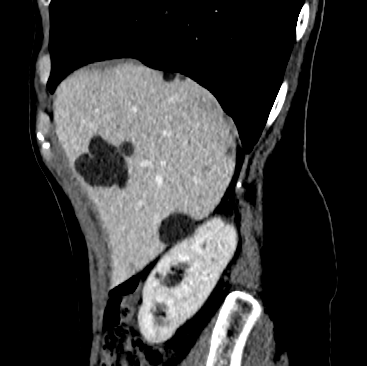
Liver CT with intravenous contrast, portal venous phase, sagittal reformatted image, liver window.
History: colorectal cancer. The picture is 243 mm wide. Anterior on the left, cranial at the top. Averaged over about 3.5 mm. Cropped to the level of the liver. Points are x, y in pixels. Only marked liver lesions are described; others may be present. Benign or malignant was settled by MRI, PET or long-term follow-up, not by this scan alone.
Five marked liver lesions are seen on this plane. (1) Markedly hypoattenuating lesion, 42 by 40 mm, in the right hepatic lobe, at (102, 164). (2) Markedly hypoattenuating lesion, 27 by 20 mm, in the right lobe, in its inferior part, at (176, 225). (3) 8 mm hypoattenuating lesion in the right lobe, subcapsular, at (168, 76). (4) 6 mm hypoattenuating lesion in the right lobe, posteriorly, at (229, 150). (5) Hypoattenuating lesion, 6 by 4 mm, in the right hepatic lobe, subcapsular, at (182, 79). Lesions 4 and 5 are too small to characterize. Lesion 1's attenuation is about 10 HU; the background liver is about 110 HU. It is well defined. All of them proved to be benign.